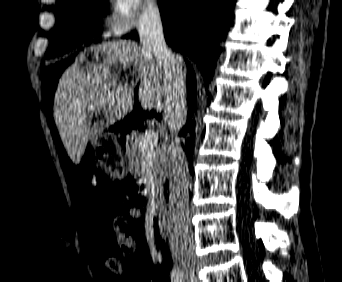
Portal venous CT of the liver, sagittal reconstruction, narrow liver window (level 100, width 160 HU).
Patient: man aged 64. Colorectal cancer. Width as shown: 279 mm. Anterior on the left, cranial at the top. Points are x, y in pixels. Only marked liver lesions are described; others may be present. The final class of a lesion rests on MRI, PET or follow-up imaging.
This plane shows three marked liver lesions. (1) 2.9 x 2.3 cm hypoattenuating lesion in the left liver lobe, at (92, 57). (2) 2.6 x 2.3 cm round hypoattenuating lesion in the left liver lobe, about 55 HU, at (127, 73). (3) 1.9 x 1.7 cm rounded hypoattenuating lesion in the left lobe, about 60 HU, at (99, 119). Lesion 1 has about 35 HU lower attenuation than the background liver (65 versus 100 HU). On further imaging or long-term follow-up, all of them proved benign.